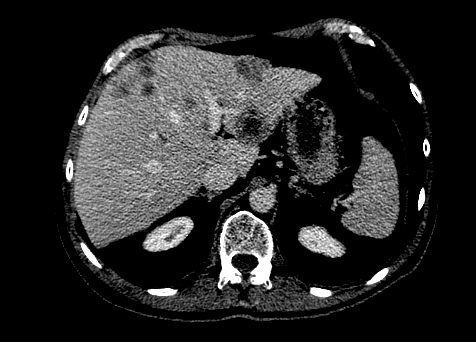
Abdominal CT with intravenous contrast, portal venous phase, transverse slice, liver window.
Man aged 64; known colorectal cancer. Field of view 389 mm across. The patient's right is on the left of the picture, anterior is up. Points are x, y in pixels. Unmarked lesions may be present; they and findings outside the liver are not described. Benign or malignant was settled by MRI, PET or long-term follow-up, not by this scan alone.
Description: This slice shows six marked liver lesions. (1) 33 by 31 mm rounded heterogeneous mass lesion in the left liver lobe, at (251, 126). (2) 27 by 24 mm round hypoattenuating focal lesion in the left hepatic lobe, subcapsular, at (250, 69). (3) Rounded heterogeneous lesion, 20 by 18 mm, mostly 55 to 85 HU, in the liver, at (143, 65). (4) 14 by 11 mm hypoattenuating focal lesion in the liver, at (148, 88). (5) Hypoattenuating lesion, 13 by 12 mm, in the right lobe, with the slice passing through its inferior margin, at (122, 89). (6) 8 by 6 mm hypoattenuating lesion in the liver, with the slice passing through its inferior margin, at (190, 101). Most of lesion 1 measures between 30 and 70 HU, relative to about 100 HU in the background liver. Its center has lower attenuation than its periphery.
IMPRESSION: Multiple liver lesions in both lobes, up to 33 mm here.
Outcome: MRI, PET or follow-up imaging showed all of them to be benign.